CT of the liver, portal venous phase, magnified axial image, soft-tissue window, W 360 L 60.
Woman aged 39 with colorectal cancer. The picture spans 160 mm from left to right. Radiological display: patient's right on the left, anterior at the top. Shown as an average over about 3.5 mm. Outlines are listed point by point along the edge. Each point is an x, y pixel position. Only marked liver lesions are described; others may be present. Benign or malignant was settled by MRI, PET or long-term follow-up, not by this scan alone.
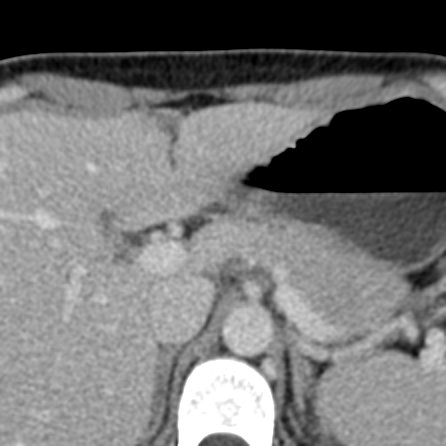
- Findings: A hypoattenuating focal lesion is seen in the left hepatic lobe; it measures about 1.1 x 0.6 cm on this slice.
- Position: Its outline runs through 150,108 158,116 173,116 175,123 169,129 160,129 154,123 155,117 146,117.
- Impression: Hypoattenuating focal lesion of 1.1 cm in the left hepatic lobe.
- Outcome: It proved benign.